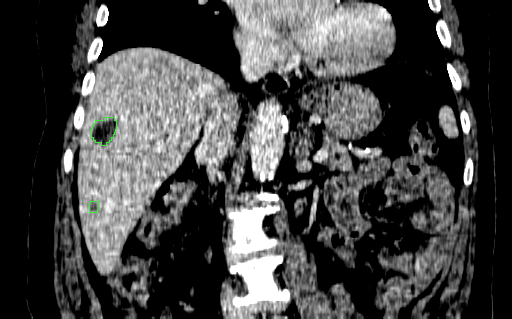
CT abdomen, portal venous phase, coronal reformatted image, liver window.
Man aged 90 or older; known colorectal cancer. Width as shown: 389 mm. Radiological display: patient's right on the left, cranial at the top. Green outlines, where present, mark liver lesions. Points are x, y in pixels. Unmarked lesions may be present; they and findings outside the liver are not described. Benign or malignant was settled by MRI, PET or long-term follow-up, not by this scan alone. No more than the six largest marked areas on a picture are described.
FINDINGS: This plane shows two marked liver lesions. (1) Oval hypoattenuating lesion, 2.2 x 1.6 cm, in the right liver lobe, at (102, 131). (2) 0.7 x 0.5 cm hypoattenuating lesion in the right hepatic lobe, with the plane passing through its anterior margin, at (94, 205). Lesion 1 has about 80 HU lower attenuation than the background liver (15 versus 95 HU).
Impression: Two liver lesions in the right lobe, the larger 2.2 cm on this plane.
Outcome: MRI, PET or follow-up imaging showed both to be benign.